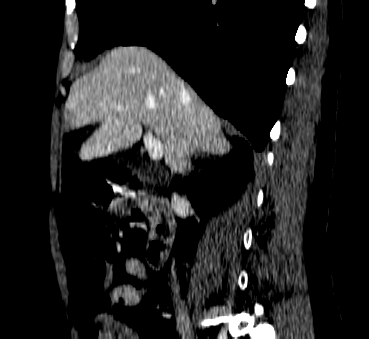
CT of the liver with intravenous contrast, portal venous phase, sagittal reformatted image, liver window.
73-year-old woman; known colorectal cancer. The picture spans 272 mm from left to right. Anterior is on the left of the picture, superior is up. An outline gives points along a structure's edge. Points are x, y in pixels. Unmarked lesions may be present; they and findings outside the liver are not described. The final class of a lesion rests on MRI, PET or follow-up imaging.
- Findings: This plane shows a hypoattenuating lesion of about 0.8 cm in the left liver lobe.
- Appearance: It is too small to characterize on this CT alone.
- Position: Its edge follows 66,111 75,111 74,118 66,118.
- Impression: Hypoattenuating lesion of 0.8 cm in the left liver lobe.
- Outcome: MRI, PET or follow-up imaging showed it to be benign.